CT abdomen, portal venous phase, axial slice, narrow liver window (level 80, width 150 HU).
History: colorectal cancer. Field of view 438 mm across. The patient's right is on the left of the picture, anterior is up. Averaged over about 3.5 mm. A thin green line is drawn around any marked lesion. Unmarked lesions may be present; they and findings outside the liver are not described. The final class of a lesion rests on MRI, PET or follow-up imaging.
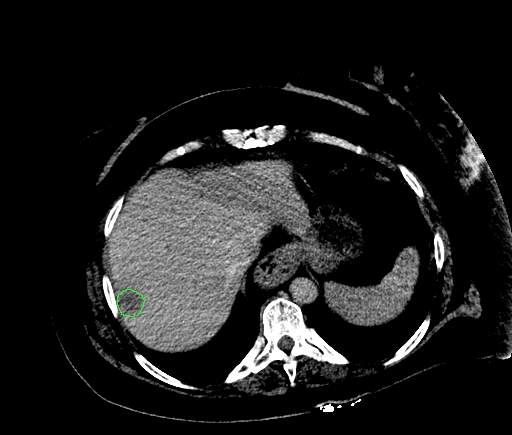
Liver: This slice shows a rounded hypoattenuating lesion of about 22 by 21 mm in the right liver lobe. This slice passes through the superior margin of the lesion. It has about 25 HU lower attenuation than the background liver (60 versus 85 HU).
Impression: Rounded hypoattenuating lesion of 22 mm in the right liver lobe.
Outcome: It was classed as benign on MRI, PET or follow-up.